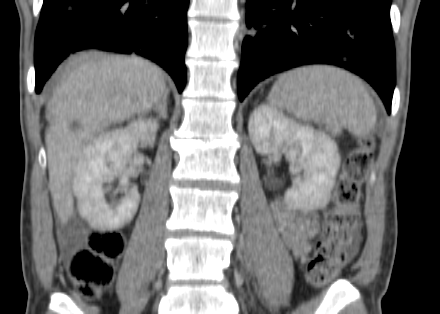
CT of the liver, portal venous phase, coronal reconstruction, soft-tissue window, W 400 L 50.
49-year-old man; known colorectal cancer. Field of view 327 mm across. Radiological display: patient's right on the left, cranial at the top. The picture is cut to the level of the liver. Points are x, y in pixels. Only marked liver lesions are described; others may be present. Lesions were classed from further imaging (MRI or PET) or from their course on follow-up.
{"findings": "This plane shows a rounded hypoattenuating lesion of about 12 by 12 mm in the right liver lobe.", "appearance": "Its attenuation is about 40 HU; the background liver is about 95 HU.", "position": "It lies at (74, 125).", "impression": "Rounded hypoattenuating lesion of 12 mm in the right liver lobe.", "outcome": "Malignant."}